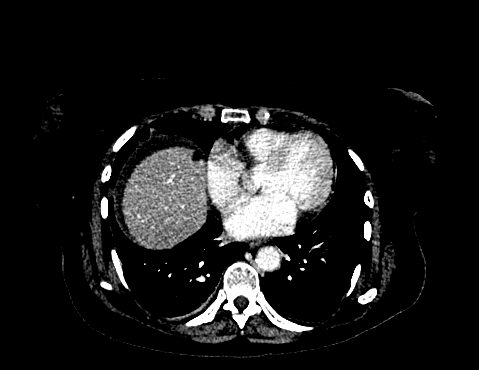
CT abdomen, contrast-enhanced, axial slice through the superior part of the liver, liver window.
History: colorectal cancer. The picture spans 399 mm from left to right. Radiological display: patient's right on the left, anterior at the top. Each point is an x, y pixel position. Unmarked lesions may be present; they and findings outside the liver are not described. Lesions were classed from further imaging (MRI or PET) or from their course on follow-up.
A hypoattenuating lesion is seen in the liver, near the hepatic dome; it measures about 8 mm on this slice. Location on the image: (195, 157). It proved to be benign.